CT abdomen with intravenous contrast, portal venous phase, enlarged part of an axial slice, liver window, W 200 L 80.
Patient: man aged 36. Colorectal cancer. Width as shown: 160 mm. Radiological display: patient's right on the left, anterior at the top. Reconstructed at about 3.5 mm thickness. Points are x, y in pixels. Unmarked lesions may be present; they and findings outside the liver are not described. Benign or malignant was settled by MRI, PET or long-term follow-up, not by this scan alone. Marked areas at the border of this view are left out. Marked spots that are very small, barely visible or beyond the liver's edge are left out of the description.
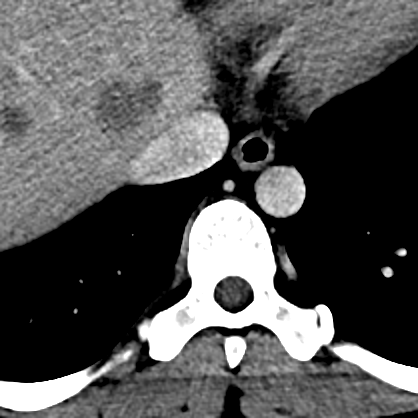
{"findings": "This slice shows at least three marked liver lesions. (1) 2.8 x 2.1 cm ovoid hypoattenuating lesion in the liver, at (122, 107). (2) 1.4 x 0.8 cm hypoattenuating focal lesion in the liver, with the slice passing through its superior margin, at (219, 34). (3) 1.0 x 0.9 cm round hypoattenuating focal lesion in the right liver lobe, at (16, 122).", "appearance": "Lesion 1's attenuation is about 55 HU; the background liver is about 90 HU.", "impression": "Multiple liver lesions, up to 2.8 cm here. All are hypoattenuating to the liver.", "outcome": "All of them proved malignant."}